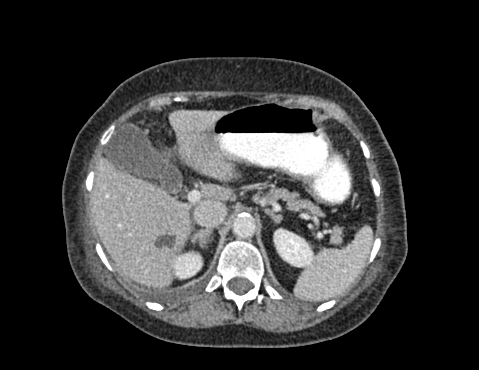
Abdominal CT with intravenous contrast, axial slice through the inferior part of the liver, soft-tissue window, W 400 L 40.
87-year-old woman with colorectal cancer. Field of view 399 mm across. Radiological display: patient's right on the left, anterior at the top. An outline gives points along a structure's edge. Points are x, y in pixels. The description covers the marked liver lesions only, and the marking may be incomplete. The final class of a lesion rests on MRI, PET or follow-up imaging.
An oval hypoattenuating lesion is seen in the right lobe, inferiorly, posteriorly; it measures about 22 by 15 mm on this slice. It measures about 10 HU relative to about 95 HU in the background liver. It is well defined. Outline: 170,232 176,233 177,246 173,248 166,247 163,249 156,248 153,242 154,237 158,234 164,234. It proved to be benign.